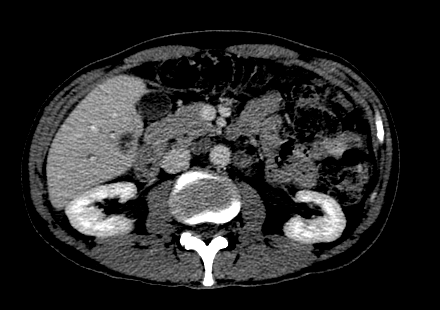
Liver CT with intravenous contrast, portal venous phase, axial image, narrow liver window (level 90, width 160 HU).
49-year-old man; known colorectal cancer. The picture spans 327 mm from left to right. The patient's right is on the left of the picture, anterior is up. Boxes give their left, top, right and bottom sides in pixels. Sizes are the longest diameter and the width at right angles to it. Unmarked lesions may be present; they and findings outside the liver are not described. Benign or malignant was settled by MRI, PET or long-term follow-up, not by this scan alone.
FINDINGS: A hypoattenuating lesion is seen in the right lobe; it measures about 2.1 x 1.1 cm on this slice. It has about 40 HU lower attenuation than the background liver (55 versus 95 HU). Its bounding box is left=120, top=129, right=135, bottom=156.
Impression: Hypoattenuating lesion in the right lobe, up to 2.1 cm here.
Outcome: It was classed as malignant on MRI, PET or follow-up.